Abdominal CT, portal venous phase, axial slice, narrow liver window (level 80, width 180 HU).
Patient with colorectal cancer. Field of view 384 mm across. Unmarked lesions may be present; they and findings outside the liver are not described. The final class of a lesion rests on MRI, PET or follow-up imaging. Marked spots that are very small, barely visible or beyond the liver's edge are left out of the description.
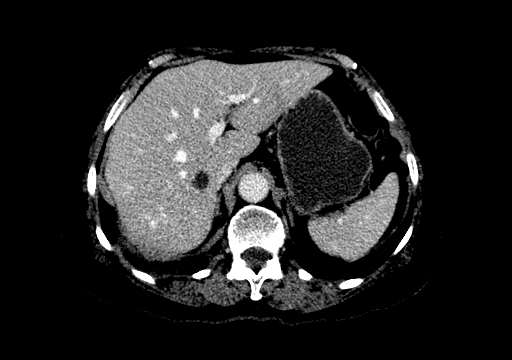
This slice shows a markedly hypoattenuating focal lesion of about 16 by 13 mm in the liver. It has about 80 HU lower attenuation than the background liver (15 versus 95 HU). It is well defined. It was classed as benign on MRI, PET or follow-up.